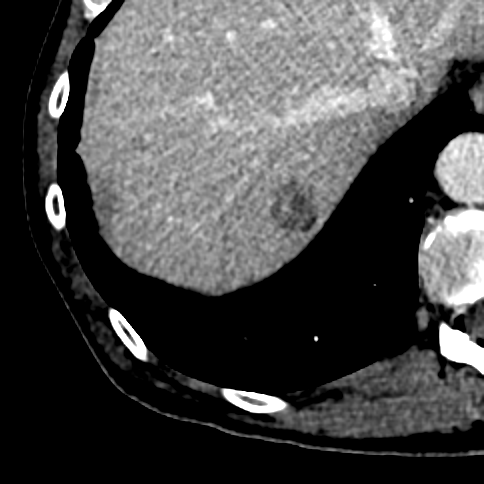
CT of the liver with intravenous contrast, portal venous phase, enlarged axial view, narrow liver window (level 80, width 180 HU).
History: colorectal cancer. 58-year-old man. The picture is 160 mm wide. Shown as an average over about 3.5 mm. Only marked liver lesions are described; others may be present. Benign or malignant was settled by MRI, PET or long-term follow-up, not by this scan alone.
{"findings": "There is a hypoattenuating lesion in the right hepatic lobe, measuring about 2.2 x 1.9 cm.", "appearance": "Its attenuation is about 60 HU; the adjacent liver is about 90 HU.", "impression": "Hypoattenuating lesion in the right hepatic lobe, up to 2.2 cm here.", "outcome": "It was classed as malignant on MRI, PET or follow-up."}